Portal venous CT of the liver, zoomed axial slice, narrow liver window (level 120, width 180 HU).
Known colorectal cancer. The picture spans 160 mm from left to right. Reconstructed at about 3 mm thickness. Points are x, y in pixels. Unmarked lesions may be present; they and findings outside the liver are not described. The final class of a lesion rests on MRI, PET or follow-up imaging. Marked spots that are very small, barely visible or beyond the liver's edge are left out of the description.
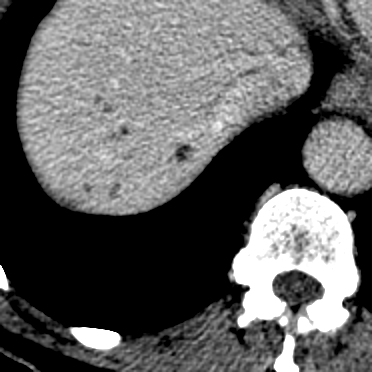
At least four marked liver lesions are seen on this slice. (1) Hypoattenuating focal lesion, 1.0 x 0.9 cm, in the right hepatic lobe, at (184, 152). (2) 1.1 x 0.6 cm hypoattenuating lesion in the right liver lobe, at (122, 130). (3) Hypoattenuating lesion, 0.7 cm, in the right hepatic lobe, at (86, 188). (4) 0.7 cm hypoattenuating focal lesion in the right lobe, at (108, 108). Lesions 3 and 4 are too small to characterize. All of them were classed as benign on MRI, PET or follow-up.